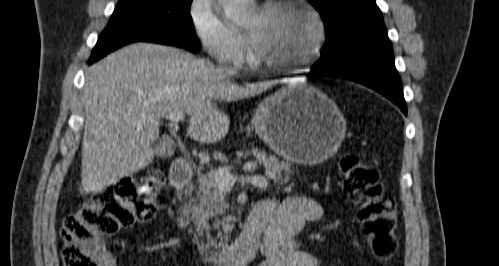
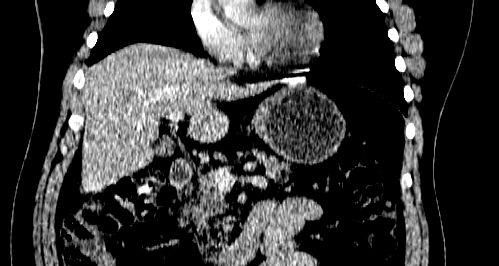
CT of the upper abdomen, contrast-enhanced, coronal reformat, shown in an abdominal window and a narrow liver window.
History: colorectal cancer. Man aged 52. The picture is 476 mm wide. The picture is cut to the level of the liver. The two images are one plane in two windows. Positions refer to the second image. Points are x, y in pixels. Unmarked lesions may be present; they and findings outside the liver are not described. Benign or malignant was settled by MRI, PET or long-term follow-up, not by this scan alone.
Description: There is a hypoattenuating lesion in the liver, measuring about 10 by 6 mm. Location on the image: (195, 78).
Summary: Hypoattenuating lesion in the liver, 10 mm on this plane.
Result of further work-up: Benign lesion.